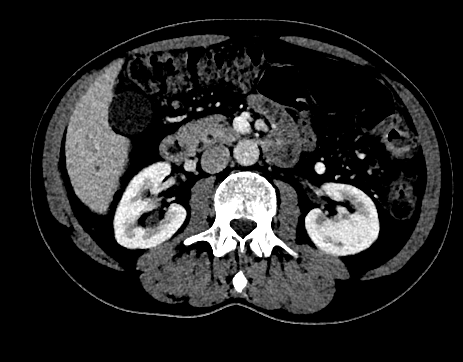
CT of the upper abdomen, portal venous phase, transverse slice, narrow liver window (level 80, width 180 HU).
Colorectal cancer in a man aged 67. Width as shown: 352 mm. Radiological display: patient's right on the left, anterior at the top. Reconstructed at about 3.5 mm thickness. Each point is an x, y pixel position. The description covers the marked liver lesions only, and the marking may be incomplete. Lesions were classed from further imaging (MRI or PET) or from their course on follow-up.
Description: This slice shows a hypoattenuating lesion of about 6 mm in the right hepatic lobe, in its inferior part. It is under 1 cm, too small to characterize on CT. Location on the image: (97, 167).
Summary: Hypoattenuating lesion of 6 mm in the right hepatic lobe.
Outcome: MRI, PET or follow-up imaging showed it to be benign.